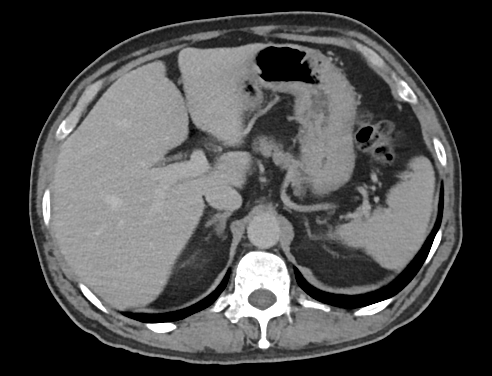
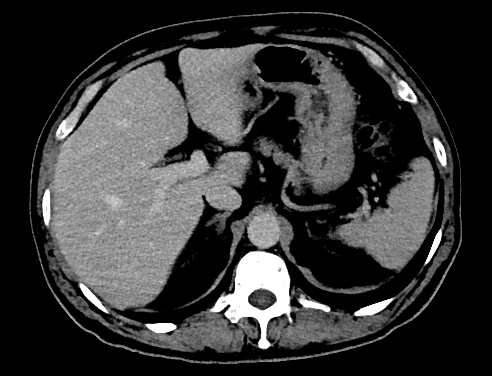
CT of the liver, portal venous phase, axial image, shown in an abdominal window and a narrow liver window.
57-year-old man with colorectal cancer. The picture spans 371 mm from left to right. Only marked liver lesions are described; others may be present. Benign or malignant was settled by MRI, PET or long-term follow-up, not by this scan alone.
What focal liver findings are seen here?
No focal lesion was marked in the liver shown.